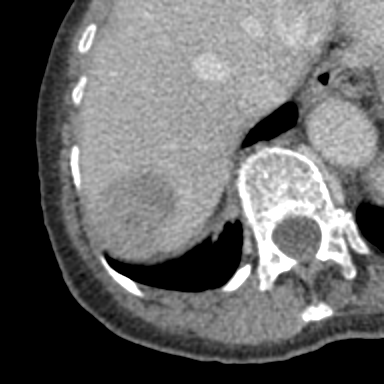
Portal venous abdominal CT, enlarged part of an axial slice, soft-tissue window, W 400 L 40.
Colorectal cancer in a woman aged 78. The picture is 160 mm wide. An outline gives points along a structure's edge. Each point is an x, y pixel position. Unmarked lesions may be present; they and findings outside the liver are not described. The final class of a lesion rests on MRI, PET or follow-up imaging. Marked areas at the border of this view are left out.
This slice shows a heterogeneous mass of about 37 by 33 mm in the right hepatic lobe. Most of it measures between 45 and 70 HU, relative to about 100 HU in the background liver. Outline: (142, 174) (155, 174) (165, 182) (177, 196) (179, 209) (175, 219) (165, 228) (163, 237) (151, 249) (142, 249) (131, 255) (118, 253) (110, 249) (108, 238) (98, 231) (92, 208) (112, 184) (129, 182). MRI, PET or follow-up imaging showed it to be malignant.